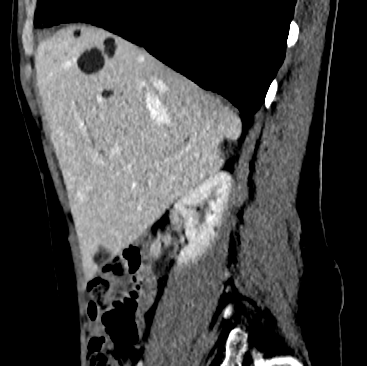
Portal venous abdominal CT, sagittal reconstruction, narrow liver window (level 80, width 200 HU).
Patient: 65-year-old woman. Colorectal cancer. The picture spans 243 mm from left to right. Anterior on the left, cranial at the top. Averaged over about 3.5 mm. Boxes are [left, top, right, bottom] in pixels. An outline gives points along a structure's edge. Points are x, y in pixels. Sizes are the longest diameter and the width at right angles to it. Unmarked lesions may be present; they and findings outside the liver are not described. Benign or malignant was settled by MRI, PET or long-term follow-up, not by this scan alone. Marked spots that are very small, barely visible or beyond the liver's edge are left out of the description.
This plane shows at least five marked liver lesions. (1) Hypoattenuating lesion, 32 by 18 mm, in the liver, outline 107,36 113,36 116,38 116,50 113,57 106,57 99,70 96,71 90,71 88,73 87,71 83,71 79,68 78,58 82,51 89,49 90,47 100,47 102,40. (2) 12 by 7 mm hypoattenuating lesion in the liver, with the plane passing through its right margin, outline 101,248 105,248 108,252 106,256 101,259 101,262 96,262 94,260 94,256 97,253 97,250 100,250. (3) Hypoattenuating lesion, 10 by 6 mm, in the right liver lobe, posteriorly, with the plane passing through its left margin, outline 223,140 228,141 227,153 224,153 223,155 220,148 221,141. (4) Hypoattenuating lesion, 7 mm, in the liver, near the dome, outline 73,29 81,29 81,35 74,37 72,32. (5) Hypoattenuating focal lesion, 7 mm, in the liver, within [102, 87, 112, 95]. Lesions 4 and 5 are under 1 cm, too small to characterize on CT. Lesion 1 measures about 10 HU relative to about 110 HU in the background liver. Its margin is well defined. All of them proved benign.